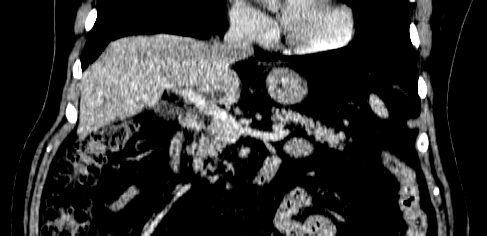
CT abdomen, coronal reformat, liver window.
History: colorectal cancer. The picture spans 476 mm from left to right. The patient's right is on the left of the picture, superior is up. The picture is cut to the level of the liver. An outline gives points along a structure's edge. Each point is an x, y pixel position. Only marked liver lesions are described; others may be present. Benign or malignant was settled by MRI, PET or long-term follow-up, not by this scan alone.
There is an ovoid markedly hypoattenuating lesion in the liver, measuring about 10 x 8 mm. It measures about 20 HU relative to about 65 HU in the background liver. Its edge follows 216,88 218,88 219,90 221,90 223,92 223,95 221,97 218,97 217,95 215,95 214,92. It proved benign.